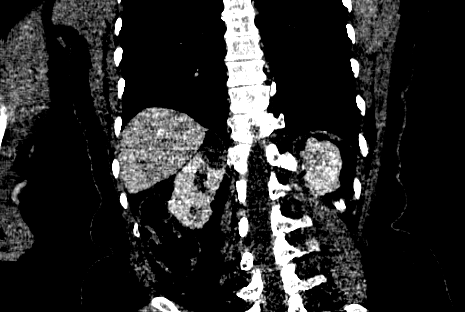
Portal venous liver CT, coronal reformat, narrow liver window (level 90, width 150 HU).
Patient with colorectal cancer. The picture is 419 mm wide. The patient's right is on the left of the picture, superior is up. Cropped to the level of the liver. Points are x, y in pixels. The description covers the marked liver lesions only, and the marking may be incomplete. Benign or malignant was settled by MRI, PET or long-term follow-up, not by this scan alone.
Liver: This plane shows a hypoattenuating lesion of about 10 by 3 mm in the right liver lobe. Position: (140, 162).
IMPRESSION: Hypoattenuating lesion in the right liver lobe, up to 10 mm here.
Outcome: Benign.